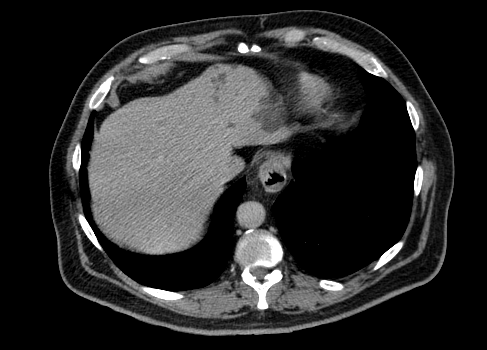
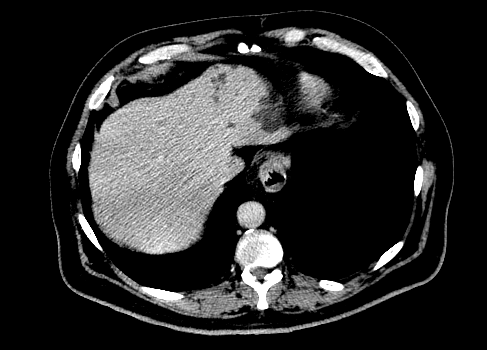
Liver CT, axial image through the mid liver, soft-tissue window, then liver window.
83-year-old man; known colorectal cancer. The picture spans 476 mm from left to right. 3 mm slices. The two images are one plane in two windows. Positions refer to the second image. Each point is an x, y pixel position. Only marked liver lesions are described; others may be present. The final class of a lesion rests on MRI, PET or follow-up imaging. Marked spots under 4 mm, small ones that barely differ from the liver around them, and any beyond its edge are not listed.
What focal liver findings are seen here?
This slice shows at least seven marked areas in the liver.
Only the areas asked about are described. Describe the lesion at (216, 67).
Hypoattenuating lesion in the left lobe, subcapsular, about 6 by 4 mm. It is too small to characterize. MRI, PET or follow-up imaging showed it to be benign.
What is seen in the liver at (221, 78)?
Hypoattenuating lesion in the liver, about 19 by 12 mm. It has about 45 HU lower attenuation than the background liver (20 versus 65 HU). It was classed as benign.
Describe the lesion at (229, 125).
Hypoattenuating lesion in the left lobe, about 7 by 4 mm. It is too small to characterize. It proved to be benign.